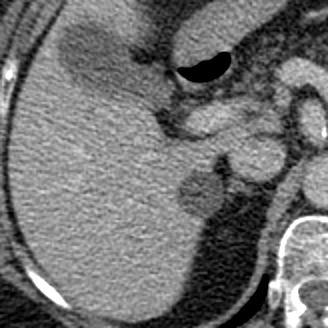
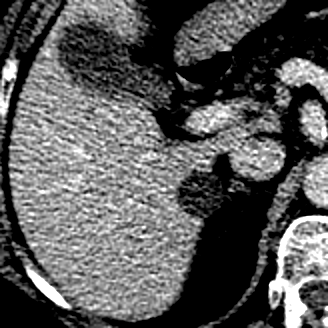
Portal venous CT of the liver, magnified axial image, shown in an abdominal window and a narrow liver window.
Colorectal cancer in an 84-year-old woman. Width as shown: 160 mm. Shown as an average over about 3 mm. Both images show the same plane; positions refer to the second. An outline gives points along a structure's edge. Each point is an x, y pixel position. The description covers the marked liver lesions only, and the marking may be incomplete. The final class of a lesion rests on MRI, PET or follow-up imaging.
FINDINGS: There is a markedly hypoattenuating focal lesion in the right lobe, subcapsular, measuring about 27 x 22 mm. Its attenuation is about 0 HU; the background liver is about 80 HU. Its margin is well defined. Its edge follows 202,172 219,176 223,186 223,195 219,205 208,211 207,215 199,219 190,219 176,209 180,182 192,174 201,174.
Conclusion: Markedly hypoattenuating focal lesion of 27 mm in the right lobe.
Outcome: It was classed as benign on MRI, PET or follow-up.